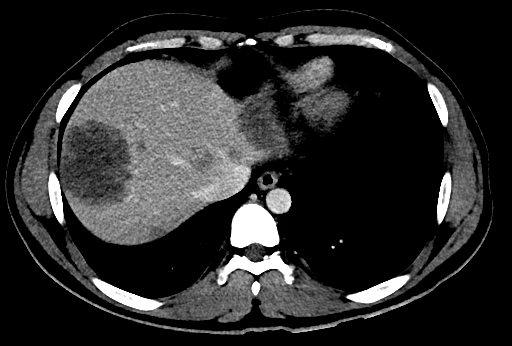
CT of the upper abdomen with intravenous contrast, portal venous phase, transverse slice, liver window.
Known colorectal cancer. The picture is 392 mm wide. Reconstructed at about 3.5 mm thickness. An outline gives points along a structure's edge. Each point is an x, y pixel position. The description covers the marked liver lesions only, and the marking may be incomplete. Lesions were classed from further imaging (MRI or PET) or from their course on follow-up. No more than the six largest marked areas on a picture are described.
Liver: This slice shows six marked liver lesions. (1) Round heterogeneous lesion, 68 x 59 mm, in the right hepatic lobe, extending to the liver capsule, outline 88,121 95,121 118,129 122,136 125,152 128,155 128,162 125,168 131,177 124,183 124,195 117,203 91,205 74,196 66,190 64,186 61,162 67,131 71,126 83,125. (2) Hypoattenuating mass lesion, 53 x 46 mm, in the liver, extending to the liver capsule, outline 263,86 270,86 274,91 280,119 284,123 288,133 293,137 300,135 298,139 293,138 290,140 285,150 276,153 255,149 246,141 238,129 237,116 242,104 255,95. (3) 15 x 8 mm hypoattenuating focal lesion in the liver, with the slice passing through its inferior margin, outline 207,154 210,155 210,162 202,169 197,168 194,163 197,160 204,159. (4) Hypoattenuating lesion, 10 x 9 mm, in the right hepatic lobe, posteriorly, subcapsular, outline 155,228 162,229 163,231 161,237 158,239 153,238 150,235 152,233 152,230. (5) Ovoid hypoattenuating lesion, 10 x 8 mm, in the liver, outline 233,148 240,152 239,160 233,159 230,156 230,151. (6) Hypoattenuating lesion, 9 x 7 mm, in the right hepatic lobe, outline 141,141 145,145 144,151 139,151 137,147 138,143. Lesion 1's attenuation varies from about 20 to 40 HU, relative to about 85 HU in the background liver.
Summary: Multiple liver lesions, up to 68 mm here.
Final class: All of them proved malignant.